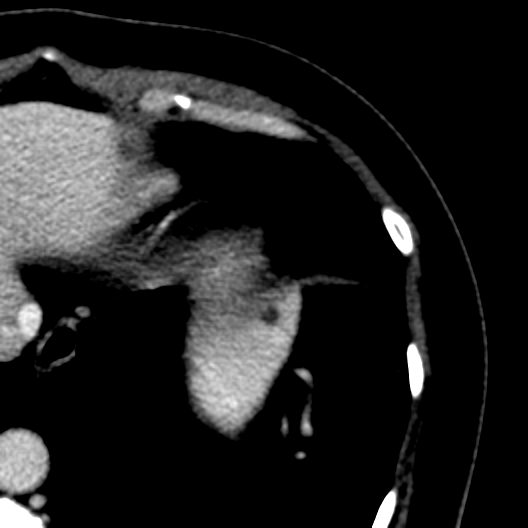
CT abdomen, portal venous phase, magnified axial image through the superior part of the liver, liver window, W 200 L 90.
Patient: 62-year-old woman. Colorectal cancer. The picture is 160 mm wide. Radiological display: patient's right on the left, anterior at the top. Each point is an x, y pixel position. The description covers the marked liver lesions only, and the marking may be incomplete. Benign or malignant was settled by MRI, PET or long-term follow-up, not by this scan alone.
{"findings": "A hypoattenuating lesion is seen in the left liver lobe, near the hepatic dome; it measures about 7 by 5 mm on this slice.", "appearance": "It is under 1 cm, too small to characterize on CT.", "position": "(269, 317).", "impression": "Hypoattenuating lesion in the left liver lobe, up to 7 mm here.", "outcome": "It was classed as benign on MRI, PET or follow-up."}